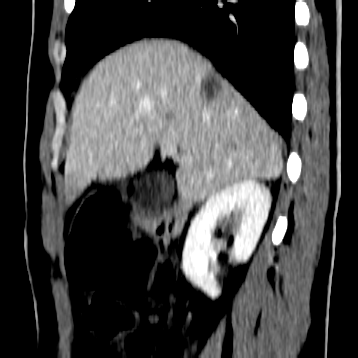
Portal venous CT of the liver, sagittal reformat, liver window, W 180 L 80.
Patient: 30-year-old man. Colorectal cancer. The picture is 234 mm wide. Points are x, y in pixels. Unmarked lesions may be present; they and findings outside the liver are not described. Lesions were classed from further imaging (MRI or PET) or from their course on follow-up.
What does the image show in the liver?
Two focal liver lesions are marked on this plane.
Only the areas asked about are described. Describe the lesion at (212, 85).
Hypoattenuating focal lesion in the right lobe, subcapsular, about 20 x 14 mm. It measures about 50 HU relative to about 100 HU in the background liver. MRI, PET or follow-up imaging showed it to be benign.
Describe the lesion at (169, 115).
Hypoattenuating lesion in the right liver lobe, about 7 mm. It is under 1 cm, too small to characterize on CT. It was classed as benign.